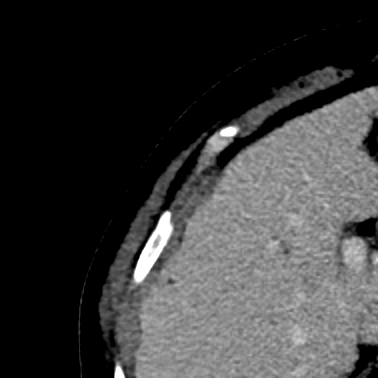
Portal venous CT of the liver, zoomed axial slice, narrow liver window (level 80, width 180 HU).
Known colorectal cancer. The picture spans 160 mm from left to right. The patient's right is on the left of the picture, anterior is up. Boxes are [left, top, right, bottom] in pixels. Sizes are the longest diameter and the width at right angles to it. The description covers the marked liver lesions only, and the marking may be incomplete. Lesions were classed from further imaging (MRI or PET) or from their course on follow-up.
FINDINGS: Hypoattenuating lesion in the right liver lobe, about 4 mm. It is too small to characterize on this CT alone. Location on the image: [166, 276, 175, 285].
Impression: Hypoattenuating lesion of 4 mm in the right liver lobe.
Outcome: On further imaging or long-term follow-up, it proved benign.